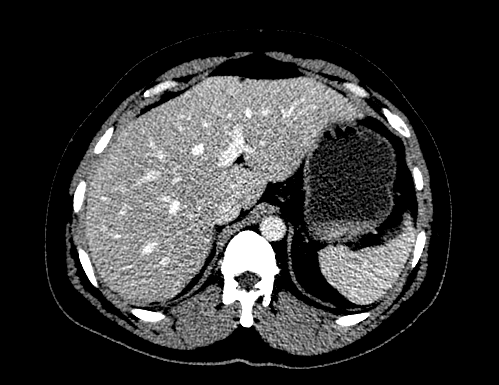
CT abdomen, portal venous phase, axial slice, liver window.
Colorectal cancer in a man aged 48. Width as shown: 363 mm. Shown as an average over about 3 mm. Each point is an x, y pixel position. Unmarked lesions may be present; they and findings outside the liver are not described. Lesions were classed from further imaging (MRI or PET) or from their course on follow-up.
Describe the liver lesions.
There is a hypoattenuating lesion in the left liver lobe, subcapsular, measuring about 6 x 4 mm.
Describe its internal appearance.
It is under 1 cm, too small to characterize on CT.
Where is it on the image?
Position: (241, 78).
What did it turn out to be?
It was classed as benign on MRI, PET or follow-up.